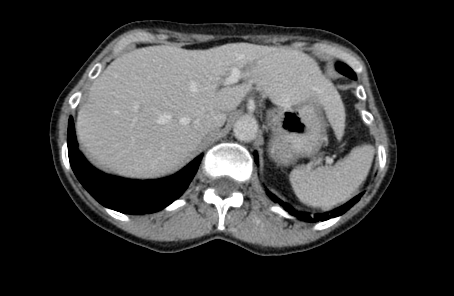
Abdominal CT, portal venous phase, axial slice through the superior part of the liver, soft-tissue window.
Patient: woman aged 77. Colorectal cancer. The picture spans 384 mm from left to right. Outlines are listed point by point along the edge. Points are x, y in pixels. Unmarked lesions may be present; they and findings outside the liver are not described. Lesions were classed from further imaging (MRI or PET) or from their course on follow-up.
- Findings: No focal liver lesion is marked on this slice. Liver attenuation is about 100 HU.